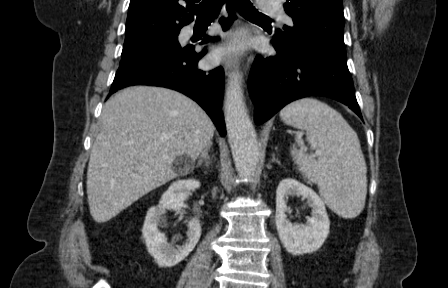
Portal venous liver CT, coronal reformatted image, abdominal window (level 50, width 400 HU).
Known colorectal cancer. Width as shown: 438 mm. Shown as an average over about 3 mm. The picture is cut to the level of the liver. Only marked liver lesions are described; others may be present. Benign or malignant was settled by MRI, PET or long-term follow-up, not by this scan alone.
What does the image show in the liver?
A round markedly hypoattenuating focal lesion is seen in the right lobe, subcapsular; it measures about 23 x 20 mm on this plane.
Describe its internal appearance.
It measures about 0 HU relative to about 85 HU in the background liver.
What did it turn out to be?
Benign lesion.